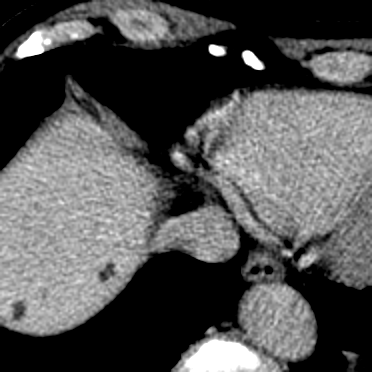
Abdominal CT, portal venous phase, enlarged part of an axial slice, liver window, W 180 L 120.
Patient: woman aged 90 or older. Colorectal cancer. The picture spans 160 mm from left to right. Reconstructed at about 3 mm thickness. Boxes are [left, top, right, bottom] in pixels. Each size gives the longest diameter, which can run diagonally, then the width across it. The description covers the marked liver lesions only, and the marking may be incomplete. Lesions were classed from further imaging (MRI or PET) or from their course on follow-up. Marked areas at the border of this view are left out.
Description: At least two marked liver lesions are seen on this slice. (1) 11 x 8 mm oval hypoattenuating lesion in the right hepatic lobe, within [98, 262, 117, 285]. (2) Hypoattenuating focal lesion, 9 mm, in the right lobe, within [10, 302, 27, 321]. Lesion 1 has about 55 HU lower attenuation than the background liver (90 versus 145 HU). It is well defined.
Impression: Multiple liver lesions in the right lobe, up to 11 mm here.
Result of further work-up: Both were benign.